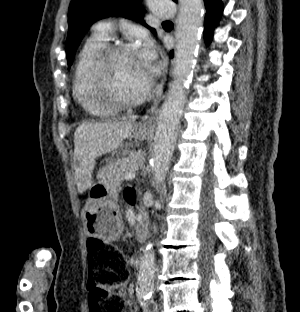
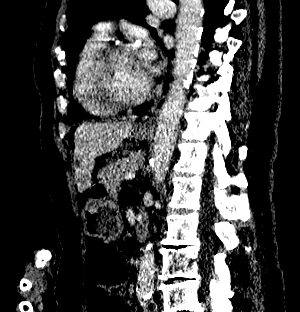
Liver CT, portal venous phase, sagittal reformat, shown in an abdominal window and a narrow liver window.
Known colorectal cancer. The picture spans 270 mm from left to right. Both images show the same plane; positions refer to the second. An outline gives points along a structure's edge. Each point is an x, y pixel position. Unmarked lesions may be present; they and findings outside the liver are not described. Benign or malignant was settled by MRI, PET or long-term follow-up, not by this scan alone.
Liver: One marked liver lesion is cut in two separate parts on this plane. (1) 12 x 10 mm rounded hypoattenuating focal lesion in the left hepatic lobe, with the plane passing through its left margin, outline 77,175 86,175 88,177 88,182 85,186 83,187 80,186 77,179. (2) 10 x 3 mm elongated mildly hyperattenuating focal lesion in the left hepatic lobe, with the plane passing through its left margin, outline 76,168 86,168 86,170 76,170. Part 1 measures about 80 HU relative to about 100 HU in the background liver.
Outcome: The lesion proved malignant.